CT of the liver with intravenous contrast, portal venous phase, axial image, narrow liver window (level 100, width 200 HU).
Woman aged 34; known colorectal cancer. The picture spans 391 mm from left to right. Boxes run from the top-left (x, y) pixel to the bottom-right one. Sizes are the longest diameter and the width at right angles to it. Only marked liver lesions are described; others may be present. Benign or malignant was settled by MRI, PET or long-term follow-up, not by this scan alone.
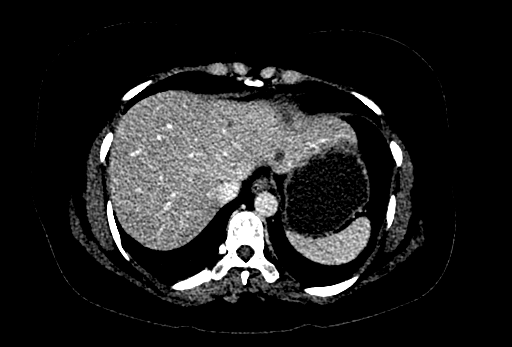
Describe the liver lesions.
This slice shows two marked liver lesions. (1) Hypoattenuating lesion, 0.8 x 0.6 cm, in the liver, within (275, 151) to (282, 161). (2) 0.5 cm hypoattenuating focal lesion in the liver, within (227, 121) to (232, 127).
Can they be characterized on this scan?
They are under 1 cm, too small to characterize on CT.
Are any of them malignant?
On further imaging or long-term follow-up, both proved benign.